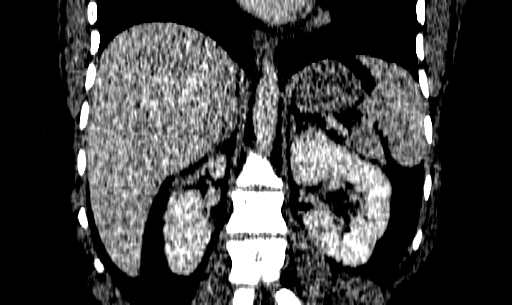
Portal venous liver CT, coronal reformatted image, liver window, W 160 L 90.
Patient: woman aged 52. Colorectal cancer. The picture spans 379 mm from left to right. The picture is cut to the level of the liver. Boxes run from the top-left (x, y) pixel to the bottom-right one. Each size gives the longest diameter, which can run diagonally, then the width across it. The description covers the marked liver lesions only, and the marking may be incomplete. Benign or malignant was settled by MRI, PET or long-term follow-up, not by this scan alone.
Findings: No liver lesion was outlined on this plane.